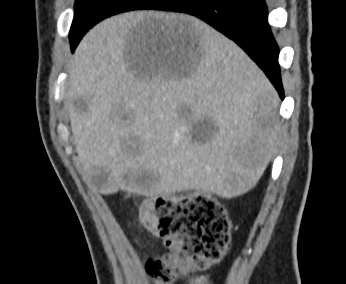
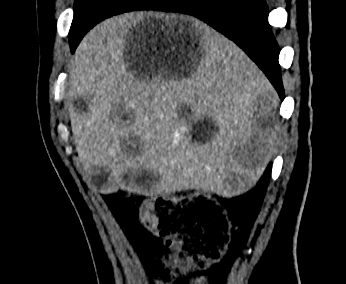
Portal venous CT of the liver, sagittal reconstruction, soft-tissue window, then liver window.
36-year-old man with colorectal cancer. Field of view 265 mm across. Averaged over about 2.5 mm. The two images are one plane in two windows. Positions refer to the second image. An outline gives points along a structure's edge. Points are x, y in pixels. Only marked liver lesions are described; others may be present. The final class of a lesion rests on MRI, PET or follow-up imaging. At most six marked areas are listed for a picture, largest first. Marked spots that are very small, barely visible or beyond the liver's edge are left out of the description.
{"findings": "At least eight marked areas are seen in the liver on this plane. Some of them are parts of one outlined lesion. (1) Round hypoattenuating lesion, 66 by 61 mm, in the right liver lobe, extending to the liver capsule, outline (145, 11) (184, 13) (185, 16) (192, 17) (195, 24) (203, 31) (204, 55) (199, 60) (196, 70) (188, 77) (182, 79) (152, 77) (148, 81) (139, 81) (133, 73) (127, 70) (123, 57) (125, 36) (128, 28) (136, 24). (2) Hypoattenuating lesion, 87 by 30 mm, about 60 HU, in the right lobe, outline (265, 89) (274, 89) (277, 96) (274, 104) (277, 105) (280, 119) (269, 136) (271, 149) (265, 164) (257, 171) (249, 171) (247, 181) (238, 189) (223, 189) (224, 177) (233, 160) (231, 152) (234, 144) (251, 128) (252, 121) (249, 118) (256, 109) (255, 99). (3) Hypoattenuating mass, 38 by 24 mm, about 30 HU, in the right hepatic lobe, outline (183, 102) (190, 103) (196, 118) (199, 118) (200, 114) (209, 114) (209, 117) (216, 122) (218, 129) (207, 142) (194, 142) (192, 140) (189, 132) (189, 122) (186, 118) (179, 117) (179, 114) (177, 112) (179, 103). (4) 31 by 19 mm ovoid hypoattenuating mass in the right hepatic lobe, about 45 HU, outline (141, 166) (143, 166) (144, 168) (154, 169) (155, 172) (158, 172) (160, 174) (159, 181) (154, 184) (153, 187) (149, 190) (136, 189) (135, 187) (130, 187) (129, 184) (126, 184) (122, 181) (121, 174) (124, 169) (140, 168). (5) Hypoattenuating lesion, 22 by 18 mm, about 60 HU, in the right hepatic lobe, outline (122, 99) (122, 101) (127, 103) (130, 107) (134, 107) (136, 111) (135, 121) (129, 126) (118, 126) (116, 122) (111, 118) (111, 114) (109, 113) (111, 112) (113, 103) (121, 102). (6) Rounded heterogeneous lesion, 21 by 19 mm, mostly 20 to 55 HU, in the right liver lobe, anteriorly, outline (94, 165) (106, 165) (112, 169) (112, 182) (111, 184) (108, 184) (107, 187) (97, 189) (86, 176) (85, 172) (87, 172) (88, 169).", "appearance": "Area 1 measures about 30 HU relative to about 80 HU in the background liver.", "impression": "Multiple liver lesions in the right lobe, up to 87 mm here.", "outcome": "On further imaging or long-term follow-up, all of them proved malignant."}